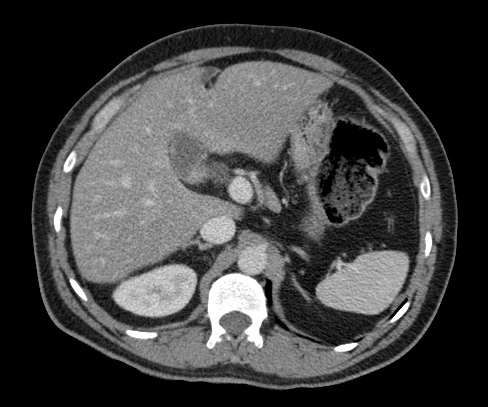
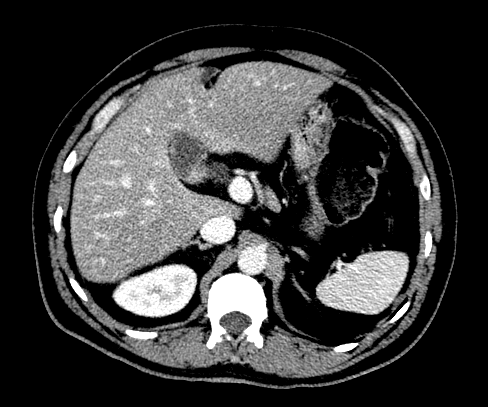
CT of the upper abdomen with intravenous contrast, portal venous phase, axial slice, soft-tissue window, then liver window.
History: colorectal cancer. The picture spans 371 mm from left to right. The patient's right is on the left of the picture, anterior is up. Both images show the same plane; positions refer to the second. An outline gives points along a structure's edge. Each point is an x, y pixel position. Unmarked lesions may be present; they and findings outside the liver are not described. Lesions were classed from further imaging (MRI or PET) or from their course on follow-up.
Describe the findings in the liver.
A markedly hypoattenuating focal lesion is seen in the left hepatic lobe, subcapsular; it measures about 14 x 7 mm on this slice.
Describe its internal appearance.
It has about 60 HU lower attenuation than the background liver (5 versus 65 HU).
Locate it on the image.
Its edge follows 207,68 214,68 215,72 208,78 201,80 201,76 204,70.
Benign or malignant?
Benign lesion.